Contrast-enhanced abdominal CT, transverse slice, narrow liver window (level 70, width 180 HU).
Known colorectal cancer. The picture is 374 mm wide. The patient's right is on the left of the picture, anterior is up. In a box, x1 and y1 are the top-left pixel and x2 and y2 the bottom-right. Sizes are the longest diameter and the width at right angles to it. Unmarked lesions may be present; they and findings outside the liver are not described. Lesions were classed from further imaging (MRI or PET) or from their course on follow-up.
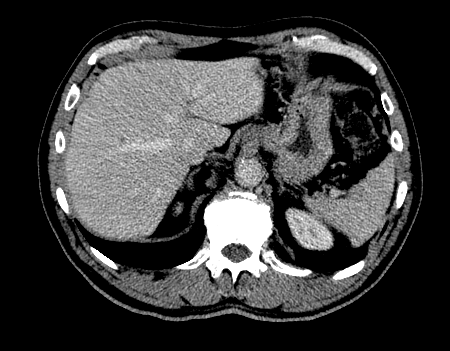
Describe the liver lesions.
Hypoattenuating focal lesion in the right hepatic lobe, about 6 mm.
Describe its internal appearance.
It is under 1 cm, too small to characterize on CT.
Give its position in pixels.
Location on the image: x1=120 y1=136 x2=126 y2=142.
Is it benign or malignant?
On further imaging or long-term follow-up, it proved benign.